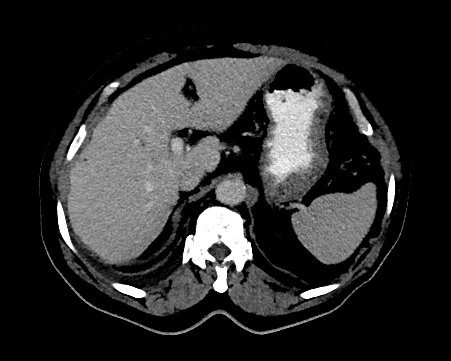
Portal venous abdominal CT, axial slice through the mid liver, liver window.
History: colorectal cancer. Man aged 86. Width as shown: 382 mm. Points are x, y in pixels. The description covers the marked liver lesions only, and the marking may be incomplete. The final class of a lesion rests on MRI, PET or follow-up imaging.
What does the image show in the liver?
There is a hypoattenuating lesion in the right lobe, measuring about 4 mm.
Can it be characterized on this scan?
It is under 1 cm, too small to characterize on CT.
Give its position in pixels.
It lies at (84, 159).
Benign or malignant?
On further imaging or long-term follow-up, it proved benign.